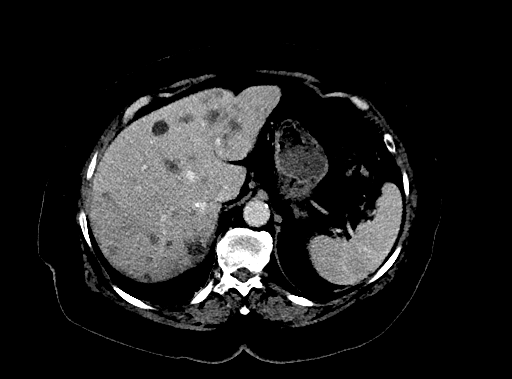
CT of the liver, portal venous phase, axial image, liver window, W 160 L 70.
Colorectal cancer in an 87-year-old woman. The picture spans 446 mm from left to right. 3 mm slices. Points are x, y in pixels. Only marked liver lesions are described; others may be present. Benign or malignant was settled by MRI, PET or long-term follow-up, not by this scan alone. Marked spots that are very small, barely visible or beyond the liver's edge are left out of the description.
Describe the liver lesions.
This slice shows at least eight marked liver lesions.
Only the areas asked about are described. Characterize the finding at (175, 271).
Hypoattenuating lesion in the right liver lobe, subcapsular, about 9 by 7 mm. It proved to be malignant.
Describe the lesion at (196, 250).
Rounded markedly hypoattenuating focal lesion in the liver, subcapsular, about 18 by 17 mm. It has about 50 HU lower attenuation than the adjacent liver (20 versus 70 HU). It proved malignant.
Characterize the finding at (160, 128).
Markedly hypoattenuating lesion in the liver, about 16 by 13 mm. It measures about 20 HU relative to about 90 HU in the background liver. It is well defined. It was classed as benign.